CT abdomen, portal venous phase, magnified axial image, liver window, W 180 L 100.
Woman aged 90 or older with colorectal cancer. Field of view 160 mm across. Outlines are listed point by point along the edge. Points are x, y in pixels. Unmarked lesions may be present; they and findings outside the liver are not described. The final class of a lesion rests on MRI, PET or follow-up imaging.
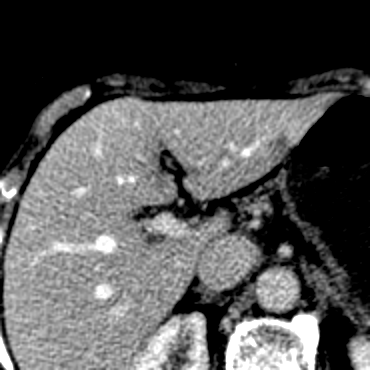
FINDINGS: A hypoattenuating lesion is seen in the left lobe; it measures about 12 by 8 mm on this slice. It has about 30 HU lower attenuation than the background liver (90 versus 120 HU). Outline: 280,134 287,136 289,145 277,155 268,155 266,153 268,140.
Impression: Hypoattenuating lesion of 12 mm in the left lobe.
Final classification: It proved benign.